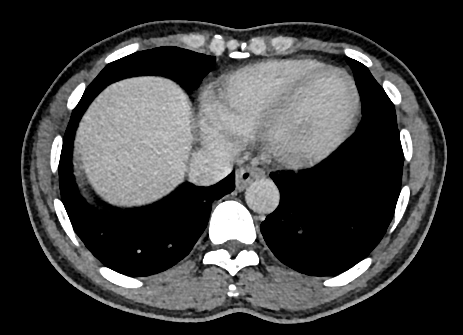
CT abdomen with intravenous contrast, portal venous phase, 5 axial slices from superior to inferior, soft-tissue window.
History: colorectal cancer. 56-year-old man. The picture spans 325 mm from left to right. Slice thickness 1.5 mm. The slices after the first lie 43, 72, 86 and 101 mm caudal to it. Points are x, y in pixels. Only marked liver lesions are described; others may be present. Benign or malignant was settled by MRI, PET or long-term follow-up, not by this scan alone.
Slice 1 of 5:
No focal lesion was marked in the liver shown.
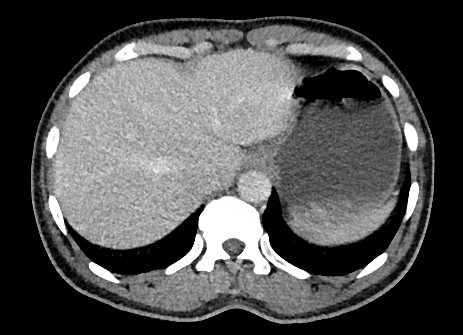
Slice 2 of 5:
No liver lesion was outlined on this slice.
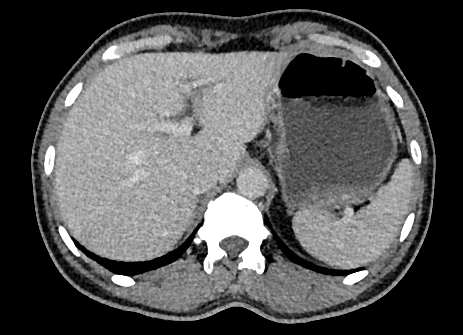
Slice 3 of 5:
No liver lesion is outlined on this slice.
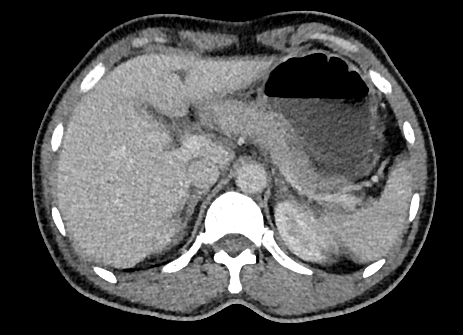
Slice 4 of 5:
No focal lesion was marked in the liver shown.
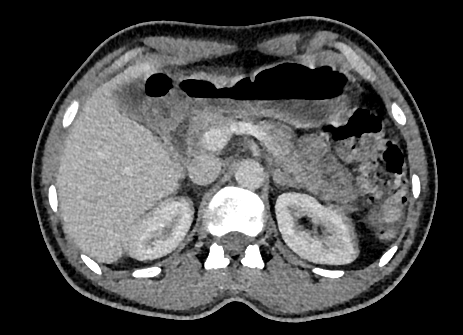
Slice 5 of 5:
No focal lesion was marked in the liver shown.
IMPRESSION: No focal liver lesion is marked in this scan.